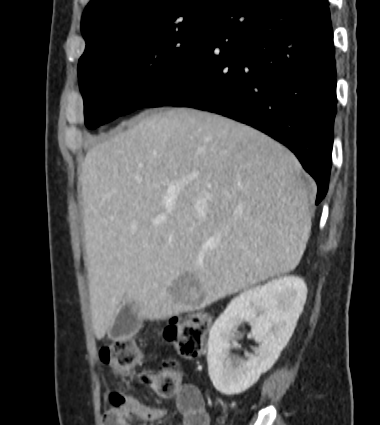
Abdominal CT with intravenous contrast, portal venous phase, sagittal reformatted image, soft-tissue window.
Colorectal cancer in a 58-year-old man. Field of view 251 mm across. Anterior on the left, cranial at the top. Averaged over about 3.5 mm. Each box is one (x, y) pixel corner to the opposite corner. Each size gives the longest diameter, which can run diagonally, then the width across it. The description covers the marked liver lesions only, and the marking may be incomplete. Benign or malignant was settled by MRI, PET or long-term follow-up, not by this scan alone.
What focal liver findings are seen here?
A round hypoattenuating focal lesion is seen in the right hepatic lobe; it measures about 2.9 x 2.6 cm on this plane.
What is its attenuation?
It has about 40 HU lower attenuation than the background liver (65 versus 105 HU).
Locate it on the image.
Position: (166, 271) to (207, 306).
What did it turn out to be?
It proved malignant.